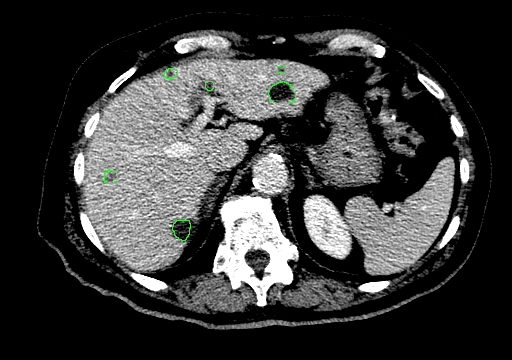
Abdominal CT, portal venous phase, transverse slice through the superior part of the liver, liver window.
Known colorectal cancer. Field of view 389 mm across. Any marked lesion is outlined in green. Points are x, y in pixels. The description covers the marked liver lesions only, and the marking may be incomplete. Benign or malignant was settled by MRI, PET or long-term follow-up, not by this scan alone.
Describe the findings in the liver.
This slice shows six marked liver lesions.
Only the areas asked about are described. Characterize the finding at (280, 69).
Hypoattenuating focal lesion in the left lobe, about 4 mm. It is too small to characterize. On further imaging or long-term follow-up, it proved benign.
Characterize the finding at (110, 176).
Hypoattenuating focal lesion in the right lobe, about 8 mm. This slice passes through the superior margin of the lesion. It proved benign.
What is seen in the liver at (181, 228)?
Round markedly hypoattenuating focal lesion in the right hepatic lobe, posteriorly, about 15 by 12 mm. It measures about 10 HU relative to about 85 HU in the background liver. It is well defined. It proved to be benign.